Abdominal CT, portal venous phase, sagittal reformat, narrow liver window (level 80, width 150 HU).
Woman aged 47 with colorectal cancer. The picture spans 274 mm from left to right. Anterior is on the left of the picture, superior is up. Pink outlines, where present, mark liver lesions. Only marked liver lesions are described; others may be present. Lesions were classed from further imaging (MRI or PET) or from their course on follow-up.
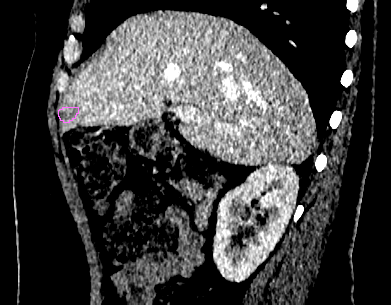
Description: Oval hypoattenuating lesion in the liver, about 14 by 9 mm. It has about 20 HU lower attenuation than the background liver (80 versus 100 HU).
Summary: Oval hypoattenuating lesion in the liver, up to 14 mm here.
Outcome: It was classed as benign on MRI, PET or follow-up.